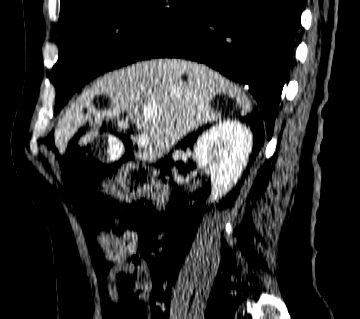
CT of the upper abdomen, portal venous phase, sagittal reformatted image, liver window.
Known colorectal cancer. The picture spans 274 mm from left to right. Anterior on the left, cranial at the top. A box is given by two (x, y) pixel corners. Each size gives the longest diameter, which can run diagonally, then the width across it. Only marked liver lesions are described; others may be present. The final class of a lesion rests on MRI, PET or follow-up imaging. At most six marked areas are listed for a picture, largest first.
{"findings": "Four marked liver lesions are seen on this plane. (1) 26 x 19 mm markedly hypoattenuating focal lesion in the right lobe, posteriorly, within (210, 92)-(241, 117). (2) Markedly hypoattenuating lesion, 16 x 13 mm, about 5 HU, in the liver, within (92, 95)-(112, 110). (3) Hypoattenuating focal lesion, 8 mm, in the right liver lobe, within (179, 74)-(188, 81). (4) 6 x 4 mm hypoattenuating focal lesion in the liver, within (81, 108)-(87, 112). Lesions 3 and 4 are too small to characterize on this CT alone.", "appearance": "Lesion 1 has about 80 HU lower attenuation than the background liver (10 versus 90 HU). Its margin is well defined.", "impression": "Four liver lesions, the largest 26 mm on this plane. All are hypoattenuating to the liver.", "outcome": "All of them proved benign."}